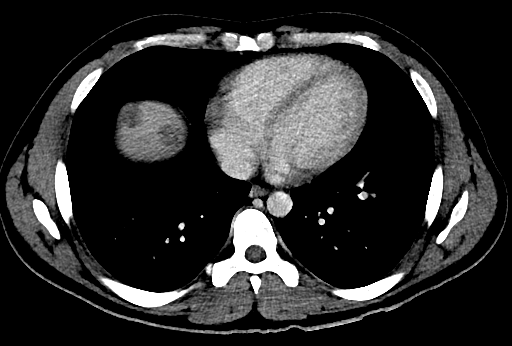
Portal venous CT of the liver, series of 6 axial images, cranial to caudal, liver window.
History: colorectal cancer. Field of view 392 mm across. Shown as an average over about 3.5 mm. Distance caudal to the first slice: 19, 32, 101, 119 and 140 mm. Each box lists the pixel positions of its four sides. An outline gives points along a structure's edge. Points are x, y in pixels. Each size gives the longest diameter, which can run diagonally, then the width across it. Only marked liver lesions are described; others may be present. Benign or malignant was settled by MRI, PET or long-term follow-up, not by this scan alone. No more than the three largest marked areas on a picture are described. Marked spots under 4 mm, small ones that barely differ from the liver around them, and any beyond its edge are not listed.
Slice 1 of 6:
Two focal liver lesions are marked on this slice. (1) 2.0 x 1.7 cm hypoattenuating lesion in the right hepatic lobe, anteriorly, subcapsular, within left=118, top=103, right=140, bottom=127. (2) 1.8 x 1.3 cm oval hypoattenuating lesion in the right liver lobe, within left=159, top=126, right=179, bottom=144. Lesion 1's attenuation is about 45 HU; the adjacent liver is about 85 HU.
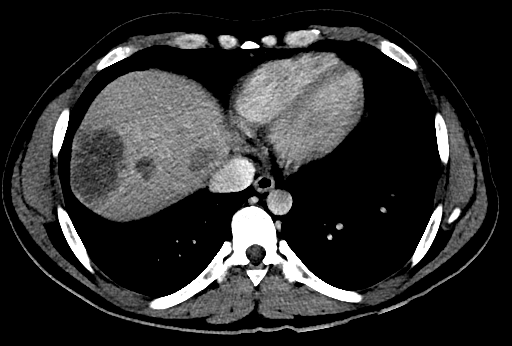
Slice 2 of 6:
Three focal liver lesions are marked on this slice. (1) 6.2 x 4.5 cm hypoattenuating lesion in the right hepatic lobe, extending to the liver capsule, within left=69, top=127, right=125, bottom=205. (2) 2.6 x 1.8 cm ovoid hypoattenuating focal lesion in the liver, within left=189, top=148, right=218, bottom=171. (3) 1.7 x 1.5 cm rounded heterogeneous lesion in the right liver lobe, mostly 25 to 50 HU, within left=136, top=158, right=155, bottom=180. Lesion 1's attenuation is about 30 HU; the background liver is about 80 HU.
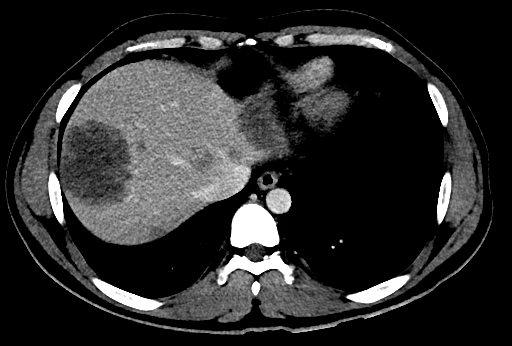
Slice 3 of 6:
This slice shows six marked liver lesions. (1) Round heterogeneous mass lesion, 6.8 x 5.9 cm, in the right hepatic lobe, extending to the liver capsule, within left=61, top=121, right=131, bottom=205. (2) 5.3 x 4.6 cm hypoattenuating mass lesion in the liver, extending to the liver capsule, within left=237, top=86, right=300, bottom=153. (3) Hypoattenuating lesion, 1.5 x 0.8 cm, in the liver, with the slice passing through its inferior margin, outline (207, 154) (210, 155) (210, 162) (202, 169) (197, 168) (194, 163) (197, 160) (204, 159). Lesion 1 measures mostly 20 to 40 HU, relative to about 85 HU in the background liver.
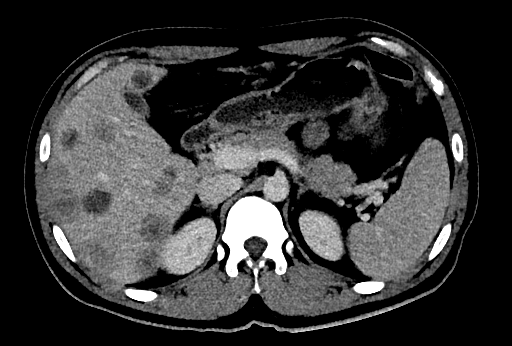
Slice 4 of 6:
This slice shows at least nine marked areas in the liver. Areas 1 and 2 are parts of one outlined lesion. (1) 4.7 x 2.4 cm mildly hypoattenuating lesion in the right liver lobe, within left=50, top=163, right=80, bottom=222. (2) 2.7 x 2.4 cm rounded mildly hypoattenuating lesion in the right hepatic lobe, posteriorly, within left=84, top=239, right=116, bottom=270. (3) 2.2 x 2.0 cm rounded hypoattenuating focal lesion in the right liver lobe, posteriorly, within left=141, top=214, right=167, bottom=241. Area 1 has about 15 HU lower attenuation than the background liver (60 versus 75 HU).
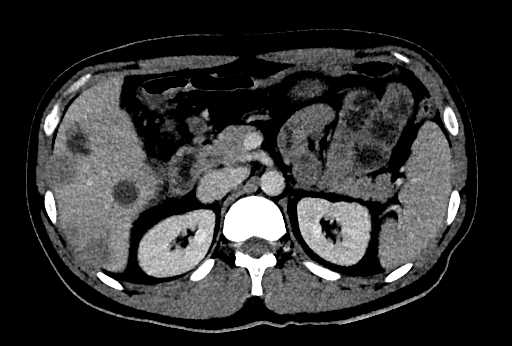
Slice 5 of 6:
Three marked areas are seen in the liver on this slice. Areas 1 and 2 are parts of one outlined lesion. (1) Heterogeneous mass, 5.0 x 2.7 cm, in the right lobe, outline (75, 123) (79, 124) (89, 132) (91, 152) (89, 156) (83, 157) (77, 161) (74, 166) (73, 176) (68, 182) (60, 184) (55, 183) (50, 178) (51, 163) (56, 158) (61, 158) (67, 153) (64, 146) (64, 143) (66, 141) (65, 131) (68, 127). (2) Mildly hypoattenuating lesion, 4.3 x 2.8 cm, in the right liver lobe, posteriorly, within left=68, top=225, right=114, bottom=265. (3) Hypoattenuating lesion, 2.0 x 1.9 cm, in the right lobe, within left=114, top=181, right=138, bottom=206. Area 1 measures mostly 20 to 65 HU, relative to about 85 HU in the background liver.
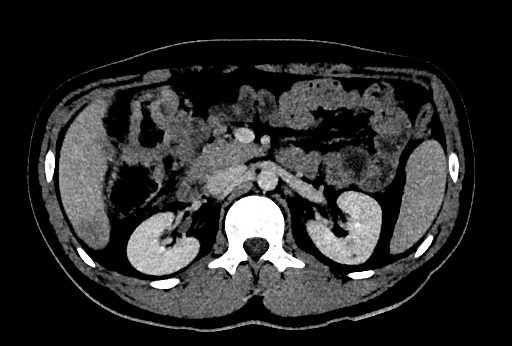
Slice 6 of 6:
This slice shows two marked areas that are joined on neighboring slices. (1) 2.0 x 1.5 cm hypoattenuating focal lesion in the right liver lobe, posteriorly, with the slice passing through its inferior margin, within left=78, top=221, right=103, bottom=241. (2) Ovoid hypoattenuating lesion, 1.7 x 1.0 cm, in the right liver lobe, with the slice passing through its inferior margin, within left=96, top=135, right=113, bottom=154. Part 1's attenuation is about 60 HU; the background liver is about 80 HU.
Conclusion: Disseminated liver lesions, more than 15. Across all its slices, the largest extends 6.4 cm transverse, 12.9 cm anteroposterior and 14.2 cm craniocaudal, with a volume of about 210 mL.
Outcome: MRI, PET or follow-up imaging showed all of them to be malignant.